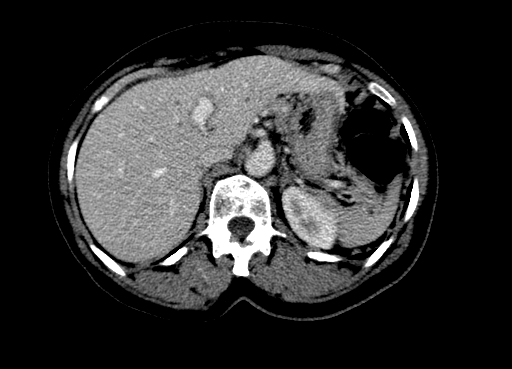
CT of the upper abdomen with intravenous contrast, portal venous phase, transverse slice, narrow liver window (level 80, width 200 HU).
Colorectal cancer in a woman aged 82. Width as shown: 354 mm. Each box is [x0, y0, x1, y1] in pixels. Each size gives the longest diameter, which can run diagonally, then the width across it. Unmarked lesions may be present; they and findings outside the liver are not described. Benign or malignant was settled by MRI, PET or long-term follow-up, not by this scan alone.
- Findings: There is a hypoattenuating lesion in the liver, measuring about 0.4 cm.
- Appearance: It is too small to characterize.
- Position: [179, 122, 182, 126].
- Impression: Hypoattenuating lesion in the liver, up to 0.4 cm here.
- Outcome: On further imaging or long-term follow-up, it proved benign.